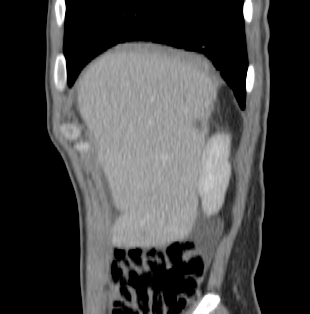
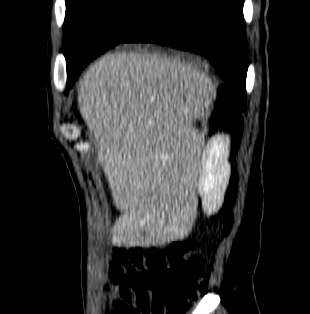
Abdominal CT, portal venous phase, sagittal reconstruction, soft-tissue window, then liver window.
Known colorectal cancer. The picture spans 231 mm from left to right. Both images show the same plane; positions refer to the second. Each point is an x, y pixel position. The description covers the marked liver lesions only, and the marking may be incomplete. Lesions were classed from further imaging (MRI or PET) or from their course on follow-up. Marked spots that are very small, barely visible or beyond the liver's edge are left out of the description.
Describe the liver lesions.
A hypoattenuating lesion is seen in the right lobe; it measures about 12 x 9 mm on this plane.
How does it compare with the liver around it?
Its attenuation is about 40 HU; the background liver is about 95 HU. It is well circumscribed.
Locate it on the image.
Location on the image: (198, 122).
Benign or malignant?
Malignant lesion.